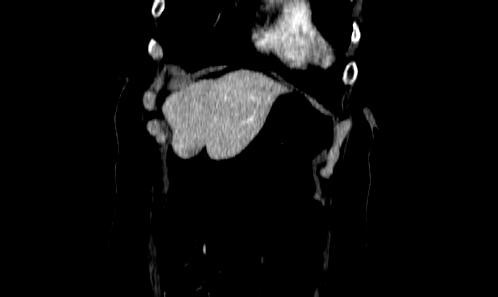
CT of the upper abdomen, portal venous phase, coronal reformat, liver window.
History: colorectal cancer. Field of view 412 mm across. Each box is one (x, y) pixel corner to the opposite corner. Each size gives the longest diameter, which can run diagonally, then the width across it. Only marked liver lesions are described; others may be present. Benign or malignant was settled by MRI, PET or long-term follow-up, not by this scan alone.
FINDINGS: Hypoattenuating lesion in the left liver lobe, subcapsular, about 9 x 5 mm. Location on the image: (188, 150) to (198, 156).
IMPRESSION: Hypoattenuating lesion of 9 mm in the left liver lobe.
Final classification: It proved benign.